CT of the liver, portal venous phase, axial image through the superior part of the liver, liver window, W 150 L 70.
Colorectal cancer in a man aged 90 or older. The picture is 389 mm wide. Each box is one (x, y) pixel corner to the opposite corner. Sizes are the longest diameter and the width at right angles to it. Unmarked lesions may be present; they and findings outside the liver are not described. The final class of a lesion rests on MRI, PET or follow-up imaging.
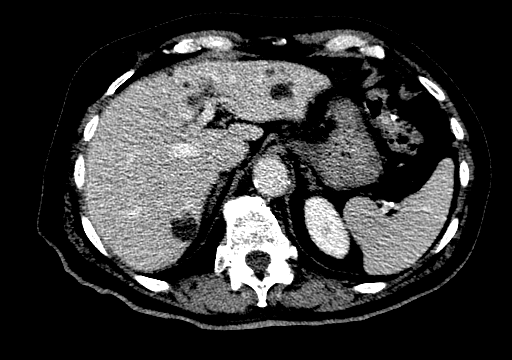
- Findings: Six marked liver lesions are seen on this slice. (1) 2.2 x 1.7 cm markedly hypoattenuating focal lesion in the right liver lobe, posteriorly, within (172, 213) to (195, 241). (2) Ovoid hypoattenuating lesion, 1.9 x 1.4 cm, in the left hepatic lobe, within (270, 83) to (293, 100). (3) 1.0 x 0.8 cm hypoattenuating lesion in the liver, with the slice passing through its inferior margin, within (187, 94) to (197, 106). (4) Hypoattenuating lesion, 0.7 cm, in the liver, within (182, 81) to (190, 88). (5) 0.6 cm hypoattenuating lesion in the left hepatic lobe, within (267, 68) to (274, 76). (6) Hypoattenuating focal lesion, 0.6 x 0.4 cm, in the liver, within (168, 69) to (172, 76). Lesions 4 and 6 are under 1 cm, too small to characterize on CT.
- Appearance: Lesion 1's attenuation is about 10 HU; the background liver is about 85 HU. Its margin is well defined.
- Impression: Multiple liver lesions in both lobes, up to 2.2 cm here. All are hypoattenuating to the liver.
- Outcome: All of them were benign.